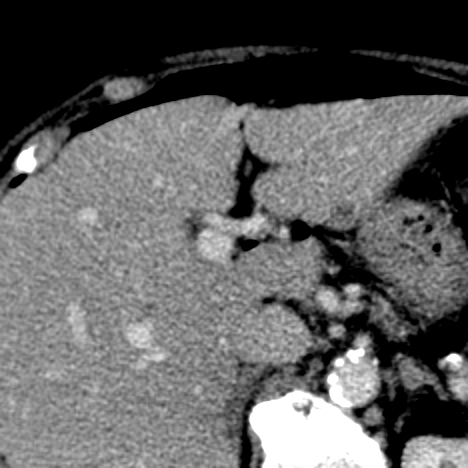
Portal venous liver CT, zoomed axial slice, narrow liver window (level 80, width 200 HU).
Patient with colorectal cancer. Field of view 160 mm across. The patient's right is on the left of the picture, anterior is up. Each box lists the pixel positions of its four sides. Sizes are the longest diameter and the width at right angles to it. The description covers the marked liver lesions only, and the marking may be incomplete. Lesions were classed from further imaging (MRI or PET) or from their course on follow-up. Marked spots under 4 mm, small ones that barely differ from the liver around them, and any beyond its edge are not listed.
{"findings": "This slice shows a hypoattenuating lesion of about 8 mm in the left hepatic lobe.", "appearance": "It is under 1 cm, too small to characterize on CT.", "position": "Its bounding box is left=332, top=200, right=355, bottom=221.", "impression": "Hypoattenuating lesion in the left hepatic lobe, 8 mm on this slice.", "outcome": "On further imaging or long-term follow-up, it proved malignant."}